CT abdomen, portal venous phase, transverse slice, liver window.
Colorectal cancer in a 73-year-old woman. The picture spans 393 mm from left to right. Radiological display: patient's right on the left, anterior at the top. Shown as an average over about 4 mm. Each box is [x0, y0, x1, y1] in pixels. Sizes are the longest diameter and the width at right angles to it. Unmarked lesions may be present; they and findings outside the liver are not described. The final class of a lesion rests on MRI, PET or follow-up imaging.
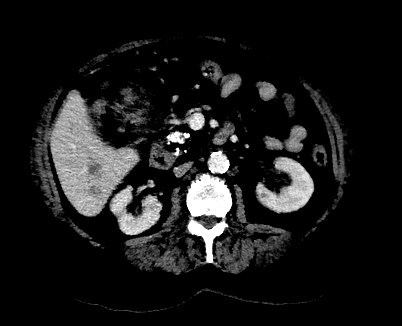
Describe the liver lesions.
This slice shows two marked liver lesions.
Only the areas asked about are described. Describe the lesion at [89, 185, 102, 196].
Hypoattenuating lesion in the right liver lobe, about 13 x 10 mm. It has about 25 HU lower attenuation than the background liver (60 versus 85 HU). On further imaging or long-term follow-up, it proved benign.
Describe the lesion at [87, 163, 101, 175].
Round hypoattenuating lesion in the right liver lobe, about 15 x 13 mm. It has about 35 HU lower attenuation than the background liver (45 versus 80 HU). It proved to be benign.